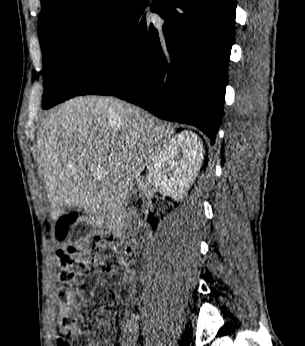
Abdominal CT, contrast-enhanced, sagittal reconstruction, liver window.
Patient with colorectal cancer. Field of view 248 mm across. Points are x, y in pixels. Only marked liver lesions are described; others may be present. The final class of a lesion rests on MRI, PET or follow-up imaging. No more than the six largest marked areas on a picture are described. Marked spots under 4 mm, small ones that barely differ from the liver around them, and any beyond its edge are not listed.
No liver lesion was outlined on this plane.